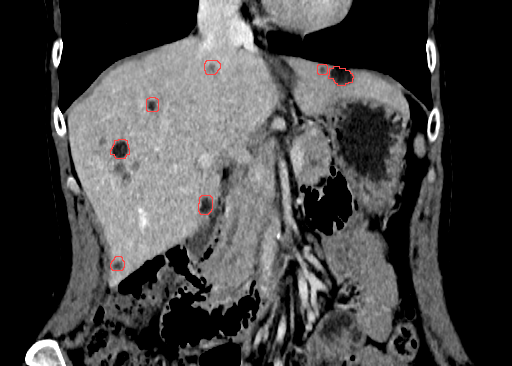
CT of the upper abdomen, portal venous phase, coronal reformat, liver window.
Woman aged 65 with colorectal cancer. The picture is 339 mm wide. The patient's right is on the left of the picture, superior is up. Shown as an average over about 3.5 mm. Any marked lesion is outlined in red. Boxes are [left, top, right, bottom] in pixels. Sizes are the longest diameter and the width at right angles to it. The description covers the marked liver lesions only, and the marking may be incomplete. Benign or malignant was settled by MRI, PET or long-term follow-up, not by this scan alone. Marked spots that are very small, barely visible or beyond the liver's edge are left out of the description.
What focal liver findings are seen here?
At least six marked liver lesions are seen on this plane.
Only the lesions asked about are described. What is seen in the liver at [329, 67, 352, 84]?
Markedly hypoattenuating lesion in the left lobe, subcapsular, about 1.6 x 1.0 cm. It has about 95 HU lower attenuation than the adjacent liver (0 versus 95 HU). It is well defined. It proved to be benign.
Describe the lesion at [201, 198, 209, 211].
Oval hypoattenuating focal lesion in the liver, about 1.0 x 0.6 cm. It proved to be benign.
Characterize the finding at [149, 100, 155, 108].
Hypoattenuating lesion in the right liver lobe, about 0.6 cm. It is too small to characterize on this CT alone. On further imaging or long-term follow-up, it proved benign.